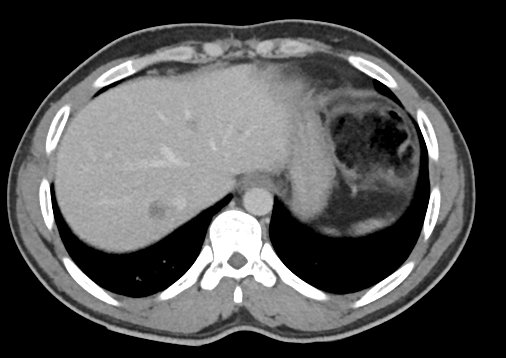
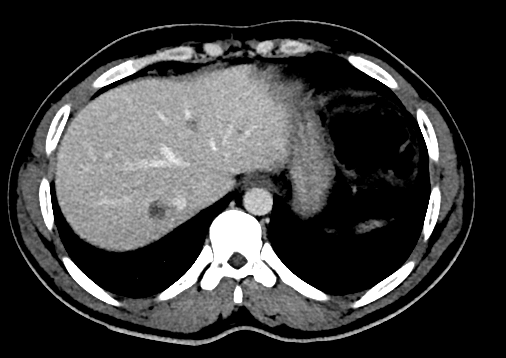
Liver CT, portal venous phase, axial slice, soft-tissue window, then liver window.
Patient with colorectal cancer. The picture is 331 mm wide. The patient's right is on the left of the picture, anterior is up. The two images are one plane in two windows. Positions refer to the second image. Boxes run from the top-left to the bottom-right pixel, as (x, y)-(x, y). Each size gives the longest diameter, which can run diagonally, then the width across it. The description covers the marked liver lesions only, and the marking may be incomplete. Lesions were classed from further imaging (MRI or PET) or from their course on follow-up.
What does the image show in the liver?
This slice shows three marked liver lesions.
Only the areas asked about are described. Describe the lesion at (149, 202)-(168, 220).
Round hypoattenuating lesion in the right lobe, about 13 by 12 mm. It has about 50 HU lower attenuation than the background liver (50 versus 100 HU). MRI, PET or follow-up imaging showed it to be benign.
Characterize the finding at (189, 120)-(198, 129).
Hypoattenuating lesion in the liver, about 8 by 6 mm. It is under 1 cm, too small to characterize on CT. It was classed as benign.
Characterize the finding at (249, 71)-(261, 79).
Hypoattenuating focal lesion in the left hepatic lobe, about 9 by 6 mm. It proved to be benign.